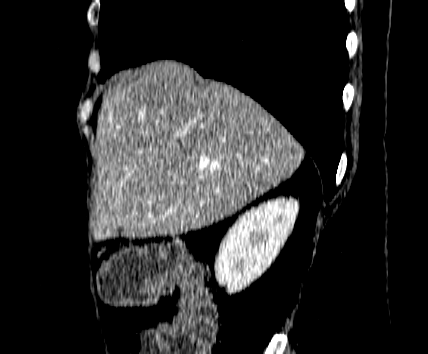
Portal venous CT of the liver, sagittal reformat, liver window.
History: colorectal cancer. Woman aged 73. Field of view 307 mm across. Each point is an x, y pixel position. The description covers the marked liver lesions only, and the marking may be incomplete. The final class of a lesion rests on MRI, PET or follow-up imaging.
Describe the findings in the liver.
Hypoattenuating focal lesion in the liver, about 6 mm.
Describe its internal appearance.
It is under 1 cm, too small to characterize on CT.
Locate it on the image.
Location on the image: (119, 231).
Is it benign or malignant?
It was classed as benign on MRI, PET or follow-up.